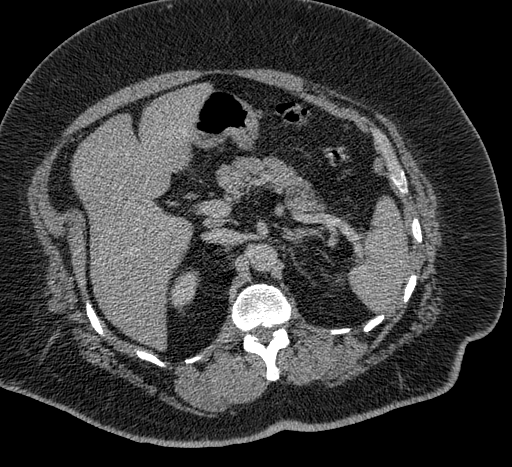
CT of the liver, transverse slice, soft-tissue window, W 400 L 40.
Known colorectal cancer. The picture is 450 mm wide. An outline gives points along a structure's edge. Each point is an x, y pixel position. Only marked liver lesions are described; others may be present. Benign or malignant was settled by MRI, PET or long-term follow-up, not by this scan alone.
No focal lesion was marked in the liver shown.